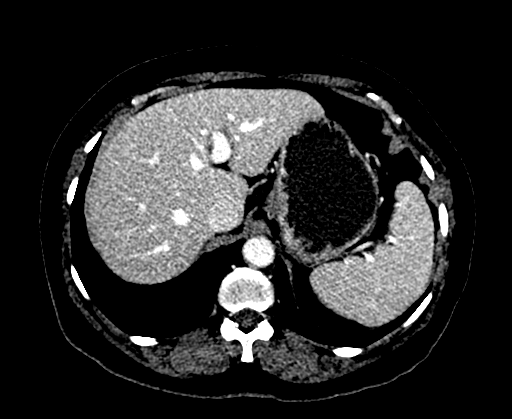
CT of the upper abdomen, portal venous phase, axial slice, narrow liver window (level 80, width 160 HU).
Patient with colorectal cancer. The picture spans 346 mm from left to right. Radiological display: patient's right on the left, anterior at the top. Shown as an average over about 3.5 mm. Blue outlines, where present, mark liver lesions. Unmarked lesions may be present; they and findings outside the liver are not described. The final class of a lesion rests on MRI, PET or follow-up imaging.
{"findings": "No focal lesion was marked in the liver shown."}